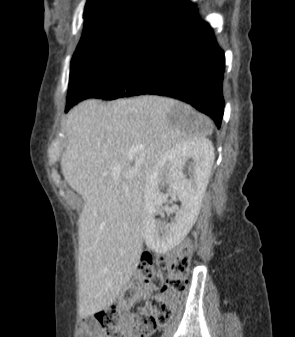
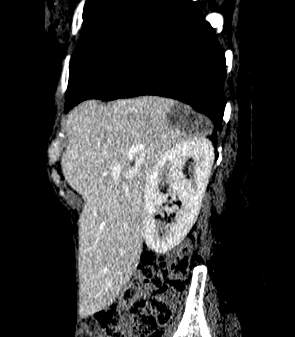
Portal venous liver CT, sagittal reconstruction, soft-tissue window, then liver window.
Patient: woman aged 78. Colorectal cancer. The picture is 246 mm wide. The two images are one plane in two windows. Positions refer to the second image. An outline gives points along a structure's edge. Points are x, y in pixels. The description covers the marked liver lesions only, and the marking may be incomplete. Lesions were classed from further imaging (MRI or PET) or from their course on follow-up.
FINDINGS: An ovoid hypoattenuating mass lesion is seen in the right hepatic lobe, subcapsular; it measures about 3.8 x 2.2 cm on this plane. It has about 50 HU lower attenuation than the background liver (55 versus 105 HU). Its outline runs through 177,101 187,104 190,108 193,109 194,112 199,113 200,115 203,116 203,118 207,120 209,124 208,130 206,132 194,133 193,136 188,136 187,133 183,132 177,126 173,125 167,118 167,113 173,102.
Impression: Ovoid hypoattenuating mass lesion in the right hepatic lobe, up to 3.8 cm here.
Outcome: Malignant lesion.